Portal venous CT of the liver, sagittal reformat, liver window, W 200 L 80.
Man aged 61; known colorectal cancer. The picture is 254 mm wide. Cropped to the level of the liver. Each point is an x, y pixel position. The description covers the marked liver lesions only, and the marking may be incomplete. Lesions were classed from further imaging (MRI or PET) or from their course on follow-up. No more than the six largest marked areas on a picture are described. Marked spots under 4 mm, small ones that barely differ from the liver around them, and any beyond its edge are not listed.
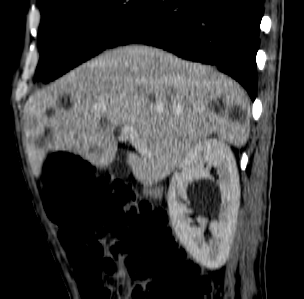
Findings: At least seven marked areas are seen in the liver on this plane. Areas 3 and 4 join outside this plane. (1) 34 by 18 mm lobulated or irregular hypoattenuating lesion in the right liver lobe, at (237, 112). (2) 15 by 13 mm hypoattenuating lesion in the liver, at (65, 101). (3) Mildly hypoattenuating lesion, 20 by 9 mm, in the right hepatic lobe, at (142, 88). (4) 17 by 8 mm hypoattenuating lesion in the right liver lobe, at (170, 90). (5) Hypoattenuating lesion, 10 by 9 mm, in the right lobe, with the plane passing through its left margin, at (104, 122). (6) 9 mm hypoattenuating focal lesion in the liver, at (50, 112). Area 1 has about 50 HU lower attenuation than the background liver (35 versus 85 HU).
Conclusion: Multiple liver lesions, up to 34 mm here. All are hypoattenuating to the liver.
Outcome: On further imaging or long-term follow-up, all of them proved malignant.